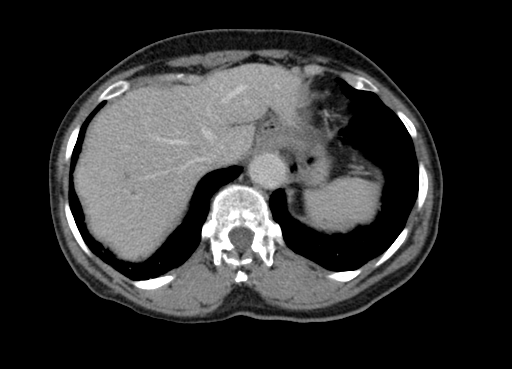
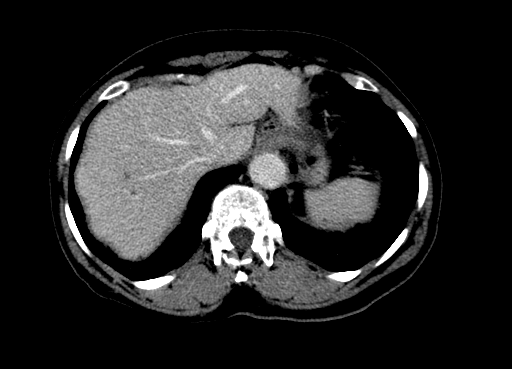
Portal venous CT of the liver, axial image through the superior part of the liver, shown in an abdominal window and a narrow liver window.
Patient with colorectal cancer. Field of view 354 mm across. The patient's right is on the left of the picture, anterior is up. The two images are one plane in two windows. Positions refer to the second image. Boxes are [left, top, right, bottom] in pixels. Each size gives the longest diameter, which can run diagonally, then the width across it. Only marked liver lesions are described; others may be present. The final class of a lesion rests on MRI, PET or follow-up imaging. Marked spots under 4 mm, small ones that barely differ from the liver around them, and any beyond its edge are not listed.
There is a hypoattenuating lesion in the right lobe, measuring about 4 mm. It is under 1 cm, too small to characterize on CT. Location on the image: [131, 190, 136, 194]. It was classed as benign on MRI, PET or follow-up.